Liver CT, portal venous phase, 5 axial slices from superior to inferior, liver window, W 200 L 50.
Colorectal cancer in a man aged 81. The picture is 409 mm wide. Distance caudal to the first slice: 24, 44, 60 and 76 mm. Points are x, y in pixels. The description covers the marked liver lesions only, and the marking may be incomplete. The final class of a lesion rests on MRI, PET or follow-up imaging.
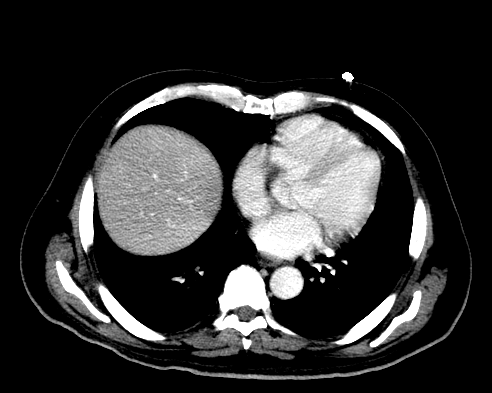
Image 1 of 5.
No focal liver lesion is marked on this slice. The liver measures about 75 HU.
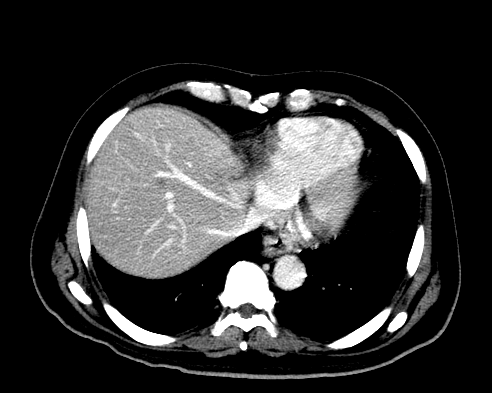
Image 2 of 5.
There is a rounded hypoattenuating focal lesion in the right hepatic lobe, measuring about 11 x 9 mm. It measures about 55 HU relative to about 75 HU in the background liver. It lies at (159, 182).
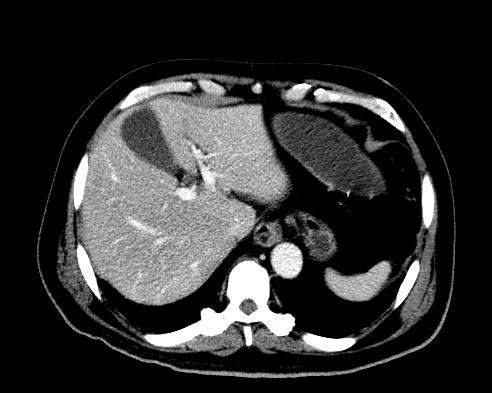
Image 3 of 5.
No liver lesion was outlined on this slice. Liver attenuation is about 80 HU.
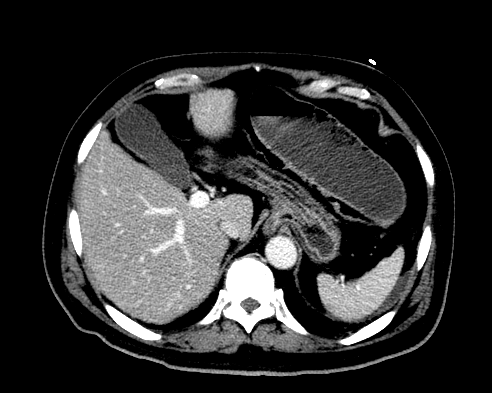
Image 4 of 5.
No liver lesion is outlined on this slice. Liver attenuation is about 75 HU.
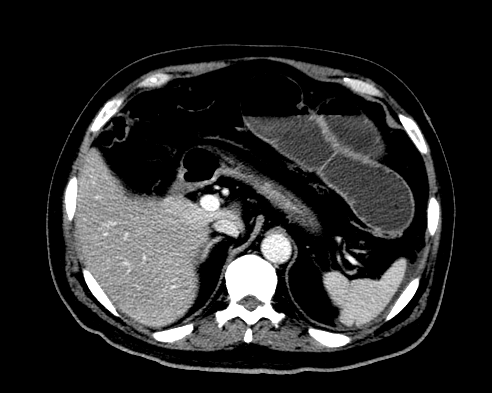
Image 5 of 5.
No liver lesion was outlined on this slice. Liver attenuation is about 75 HU.
Summary: One liver lesion is marked in the scan in the right lobe. It has a longest axial diameter of 11 mm over all slices and a craniocaudal extent of 8 mm; its volume is about 0.41 mL.
Outcome: It proved malignant.